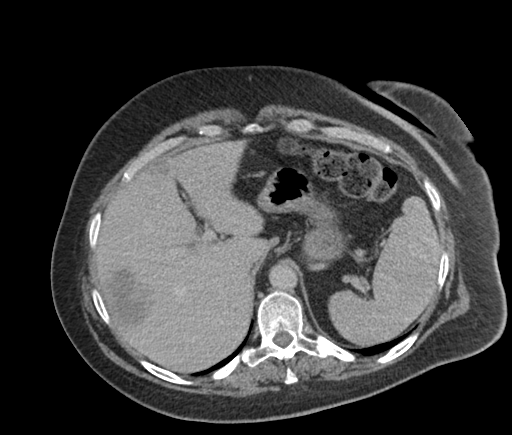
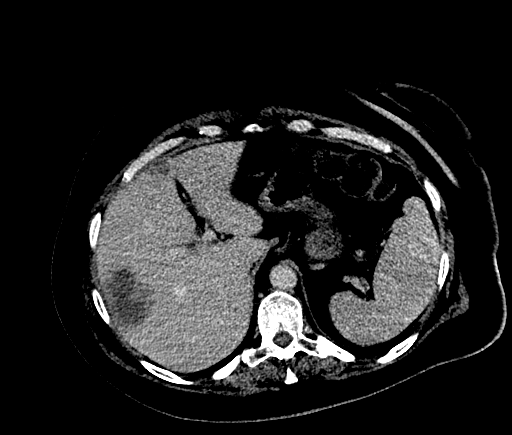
Portal venous abdominal CT, axial slice, soft-tissue window, then liver window.
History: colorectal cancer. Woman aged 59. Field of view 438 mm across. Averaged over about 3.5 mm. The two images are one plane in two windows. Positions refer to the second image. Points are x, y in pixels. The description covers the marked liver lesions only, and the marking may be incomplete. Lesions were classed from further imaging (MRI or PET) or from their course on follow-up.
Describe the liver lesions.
Two focal liver lesions are marked on this slice.
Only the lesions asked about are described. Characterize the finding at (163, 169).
Hypoattenuating lesion in the liver, about 1.4 x 1.2 cm. Its attenuation is about 50 HU; the adjacent liver is about 75 HU. It was classed as malignant.
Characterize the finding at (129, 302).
Rounded hypoattenuating mass lesion in the right liver lobe, about 5.1 x 4.4 cm. It measures about 50 HU relative to about 85 HU in the background liver. MRI, PET or follow-up imaging showed it to be benign.